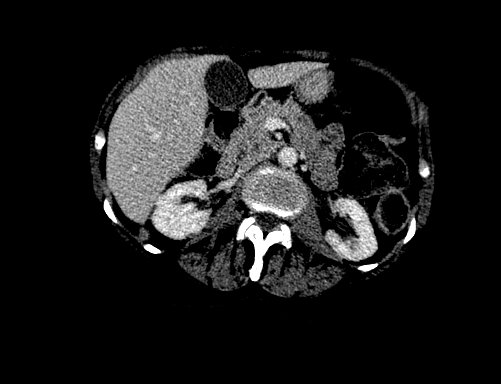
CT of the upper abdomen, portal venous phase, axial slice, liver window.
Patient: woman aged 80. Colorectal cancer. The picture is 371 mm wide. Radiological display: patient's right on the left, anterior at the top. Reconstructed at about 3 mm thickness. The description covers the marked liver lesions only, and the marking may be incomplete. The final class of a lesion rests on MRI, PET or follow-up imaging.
Liver: No liver lesion was outlined on this slice. Liver attenuation is about 105 HU.